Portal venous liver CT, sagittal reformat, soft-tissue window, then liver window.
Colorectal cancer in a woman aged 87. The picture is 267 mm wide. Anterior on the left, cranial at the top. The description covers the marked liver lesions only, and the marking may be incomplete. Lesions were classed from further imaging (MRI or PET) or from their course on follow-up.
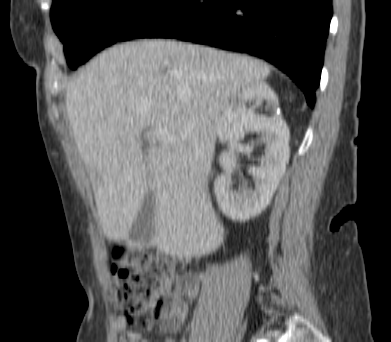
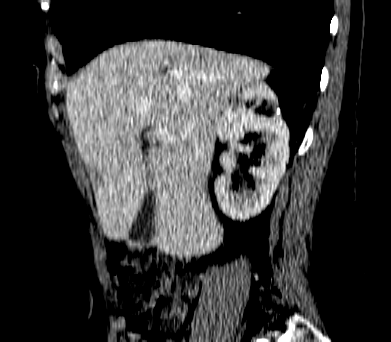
FINDINGS: There is a hypoattenuating focal lesion in the liver, measuring about 15 x 9 mm. It measures about 75 HU relative to about 100 HU in the background liver.
Summary: Hypoattenuating focal lesion in the liver, up to 15 mm here.
Outcome: On further imaging or long-term follow-up, it proved benign.